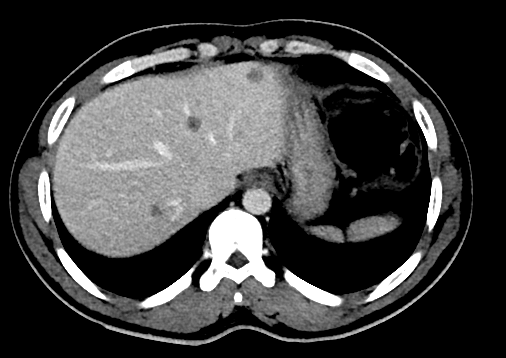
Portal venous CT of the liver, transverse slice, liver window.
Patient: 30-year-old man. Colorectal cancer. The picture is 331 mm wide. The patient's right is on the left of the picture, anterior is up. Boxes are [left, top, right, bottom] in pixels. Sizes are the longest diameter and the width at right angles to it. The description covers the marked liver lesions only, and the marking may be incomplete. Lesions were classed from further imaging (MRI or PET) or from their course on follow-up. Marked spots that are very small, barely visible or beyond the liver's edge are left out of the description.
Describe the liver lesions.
This slice shows at least two marked liver lesions. (1) Rounded hypoattenuating focal lesion, 12 by 10 mm, in the left lobe, within [247, 68, 264, 83]. (2) Hypoattenuating lesion, 9 mm, in the liver, within [188, 117, 200, 130]. Lesion 2 is too small to characterize.
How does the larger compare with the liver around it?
Lesion 1's attenuation is about 75 HU; the background liver is about 110 HU.
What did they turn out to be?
MRI, PET or follow-up imaging showed both to be benign.